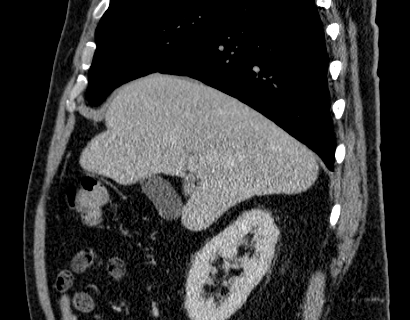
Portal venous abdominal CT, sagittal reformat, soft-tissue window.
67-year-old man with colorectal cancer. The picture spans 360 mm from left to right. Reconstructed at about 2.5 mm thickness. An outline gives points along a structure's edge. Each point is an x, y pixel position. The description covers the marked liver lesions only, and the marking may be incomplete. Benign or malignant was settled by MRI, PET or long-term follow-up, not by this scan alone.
- Findings: No liver lesion was outlined on this plane.